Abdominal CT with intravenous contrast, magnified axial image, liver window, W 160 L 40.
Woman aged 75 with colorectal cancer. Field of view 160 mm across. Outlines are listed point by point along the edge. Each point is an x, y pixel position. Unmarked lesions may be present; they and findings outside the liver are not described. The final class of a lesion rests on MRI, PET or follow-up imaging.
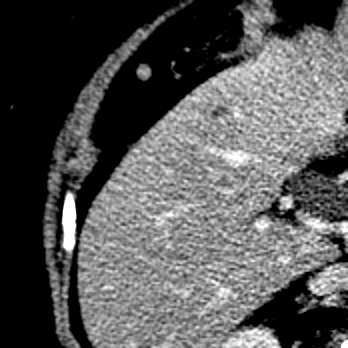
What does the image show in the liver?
There is an ovoid hypoattenuating lesion in the liver, measuring about 11 x 6 mm.
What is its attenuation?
It has about 40 HU lower attenuation than the background liver (20 versus 60 HU).
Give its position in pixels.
Its edge follows (216, 104) (223, 104) (231, 112) (231, 115) (212, 117) (208, 112).
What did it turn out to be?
Benign.